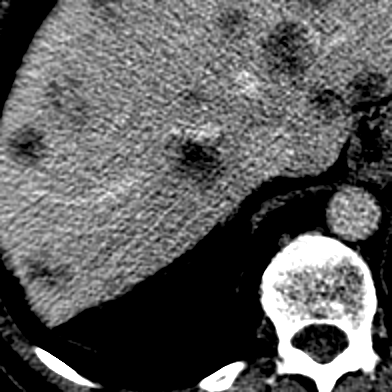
Portal venous liver CT, zoomed axial slice, narrow liver window (level 100, width 160 HU).
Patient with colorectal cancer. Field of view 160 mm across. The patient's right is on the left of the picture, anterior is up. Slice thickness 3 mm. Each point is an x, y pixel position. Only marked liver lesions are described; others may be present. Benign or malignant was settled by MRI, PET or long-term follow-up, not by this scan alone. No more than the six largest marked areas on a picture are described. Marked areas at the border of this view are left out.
This slice shows at least seven marked areas in the liver. Areas 2 and 3 join outside this slice. (1) Heterogeneous lesion, 27 x 22 mm, in the liver, at (197, 162). (2) 24 x 21 mm round heterogeneous lesion in the left lobe, mostly 45 to 75 HU, at (288, 51). (3) Heterogeneous lesion, 34 x 17 mm, mostly 30 to 70 HU, mainly in the left lobe, at (330, 106). (4) 22 x 14 mm oval hypoattenuating focal lesion in the right liver lobe, about 75 HU, at (43, 268). (5) 16 x 14 mm round hypoattenuating lesion in the right hepatic lobe, about 55 HU, at (27, 147). (6) 15 x 13 mm rounded hypoattenuating focal lesion in the liver, about 70 HU, at (234, 25). Most of area 1 measures between 25 and 65 HU, relative to about 95 HU in the background liver. On further imaging or long-term follow-up, all of them proved benign.